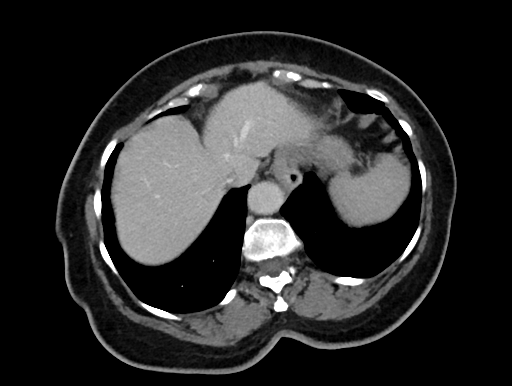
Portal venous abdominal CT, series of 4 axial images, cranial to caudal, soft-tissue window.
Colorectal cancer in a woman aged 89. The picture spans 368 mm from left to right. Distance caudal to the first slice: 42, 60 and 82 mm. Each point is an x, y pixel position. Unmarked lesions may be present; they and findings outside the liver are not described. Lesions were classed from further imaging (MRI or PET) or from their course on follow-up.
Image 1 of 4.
A hypoattenuating lesion is seen in the left liver lobe, subcapsular; it measures about 0.4 cm on this slice. It is too small to characterize. Location on the image: (289, 101).
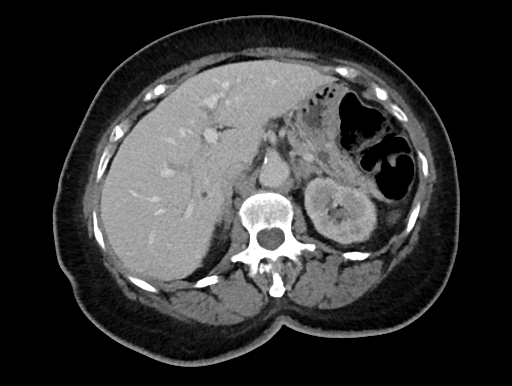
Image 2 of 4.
Hypoattenuating lesion in the right hepatic lobe, about 0.6 cm. It is under 1 cm, too small to characterize on CT. Location on the image: (204, 194).
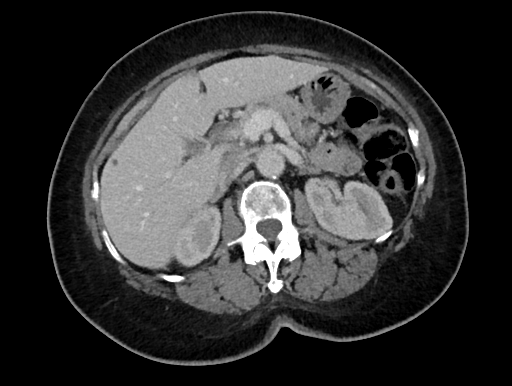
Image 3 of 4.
A hypoattenuating lesion is seen in the right liver lobe; it measures about 0.6 cm on this slice. It is too small to characterize. It lies at (115, 163).
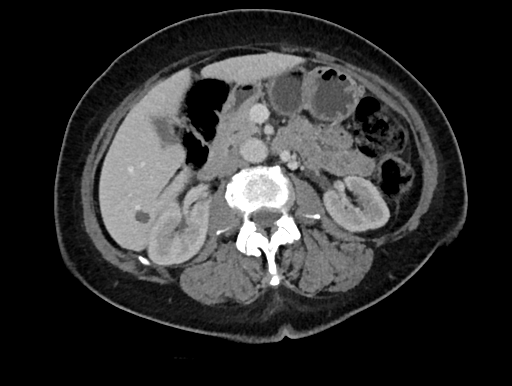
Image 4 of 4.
This slice shows a hypoattenuating lesion of about 1.2 x 0.9 cm in the right liver lobe. Its attenuation is about 25 HU; the background liver is about 115 HU. It is well defined. Position: (141, 216).
Impression: These slices show four marked liver lesions in both lobes. Across all its slices, the largest extends 1.1 cm transverse, 1.1 cm anteroposterior and 0.8 cm craniocaudal, with a volume of about 0.53 mL.
Outcome: MRI, PET or follow-up imaging showed all of them to be benign.